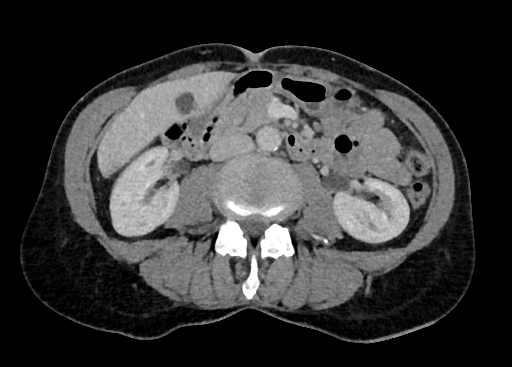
CT of the liver with intravenous contrast, portal venous phase, axial image through the inferior part of the liver, soft-tissue window.
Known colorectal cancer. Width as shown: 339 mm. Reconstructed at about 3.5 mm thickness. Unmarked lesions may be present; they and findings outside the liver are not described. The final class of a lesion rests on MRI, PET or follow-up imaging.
- Findings: This slice shows a markedly hypoattenuating lesion of about 1.6 x 1.3 cm in the liver.
- Appearance: Its attenuation is about 15 HU; the background liver is about 110 HU. It is well circumscribed.
- Impression: Markedly hypoattenuating lesion in the liver, up to 1.6 cm here.
- Outcome: It was classed as benign on MRI, PET or follow-up.